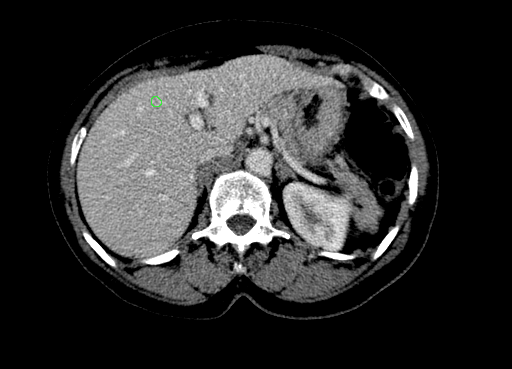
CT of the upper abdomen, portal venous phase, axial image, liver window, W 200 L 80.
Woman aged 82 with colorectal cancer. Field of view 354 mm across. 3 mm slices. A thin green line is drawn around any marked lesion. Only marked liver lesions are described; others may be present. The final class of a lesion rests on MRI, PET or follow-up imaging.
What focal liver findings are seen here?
A nearly isoattenuating lesion is seen in the liver; it measures about 4 mm on this slice.
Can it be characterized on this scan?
It is too small to characterize.
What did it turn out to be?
MRI, PET or follow-up imaging showed it to be benign.